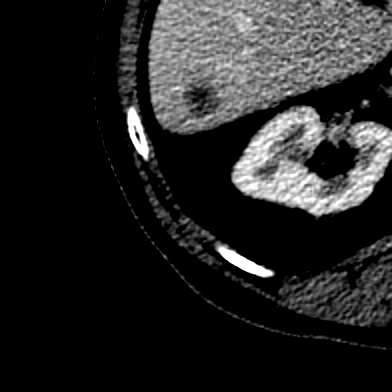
Liver CT, portal venous phase, enlarged axial view, liver window.
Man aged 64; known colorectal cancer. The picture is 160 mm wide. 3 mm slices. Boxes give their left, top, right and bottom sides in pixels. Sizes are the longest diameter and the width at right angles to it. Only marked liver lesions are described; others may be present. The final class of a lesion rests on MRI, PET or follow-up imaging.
FINDINGS: This slice shows a round hypoattenuating focal lesion of about 14 x 13 mm in the right hepatic lobe. It has about 55 HU lower attenuation than the background liver (50 versus 105 HU). Position: left=186, top=86, right=219, bottom=119.
IMPRESSION: Round hypoattenuating focal lesion in the right hepatic lobe, 14 mm on this slice.
Outcome: On further imaging or long-term follow-up, it proved benign.